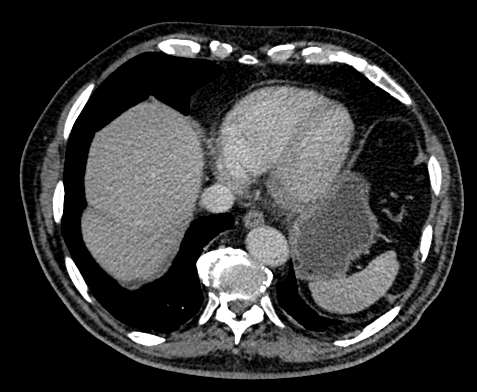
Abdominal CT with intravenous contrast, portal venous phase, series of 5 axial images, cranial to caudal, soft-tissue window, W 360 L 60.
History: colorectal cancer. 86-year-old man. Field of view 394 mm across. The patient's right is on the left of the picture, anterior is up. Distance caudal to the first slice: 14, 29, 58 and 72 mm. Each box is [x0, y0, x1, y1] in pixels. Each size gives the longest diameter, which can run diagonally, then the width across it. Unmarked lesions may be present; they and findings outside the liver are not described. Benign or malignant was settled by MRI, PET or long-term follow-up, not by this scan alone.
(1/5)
No liver lesion was outlined on this slice.
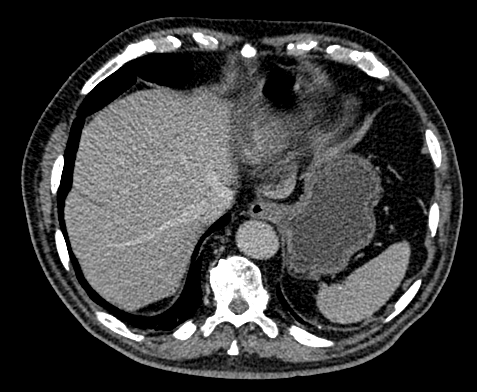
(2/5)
No focal liver lesion is marked on this slice.
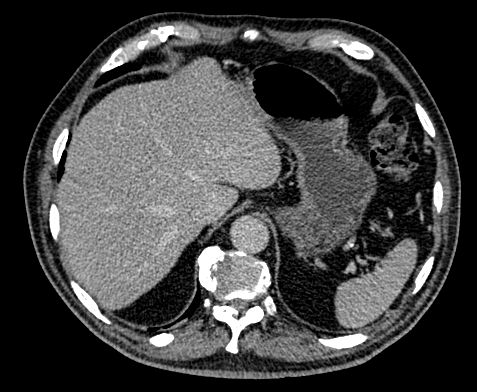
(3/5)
No focal liver lesion is marked on this slice.
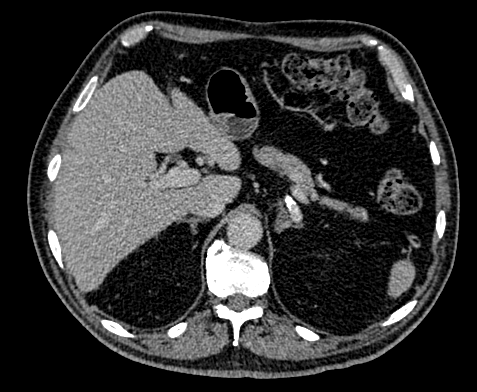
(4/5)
No liver lesion was outlined on this slice.
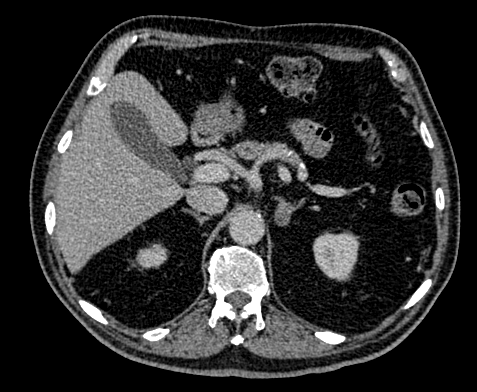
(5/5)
No liver lesion was outlined on this slice.
Impression: No liver lesion was marked on any slice.